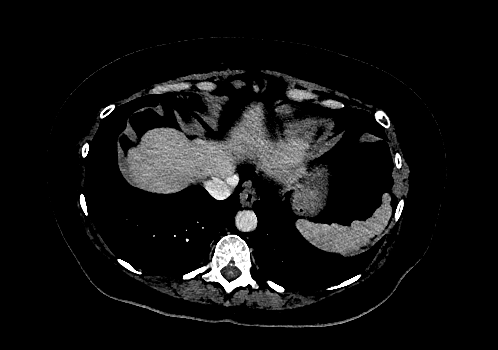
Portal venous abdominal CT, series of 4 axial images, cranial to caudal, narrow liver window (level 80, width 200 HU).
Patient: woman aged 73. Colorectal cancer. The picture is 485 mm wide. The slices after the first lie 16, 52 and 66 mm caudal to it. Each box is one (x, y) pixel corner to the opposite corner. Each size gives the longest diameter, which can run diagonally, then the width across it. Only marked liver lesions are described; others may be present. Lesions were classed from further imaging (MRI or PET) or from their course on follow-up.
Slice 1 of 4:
No liver lesion is outlined on this slice. Liver attenuation is about 90 HU.
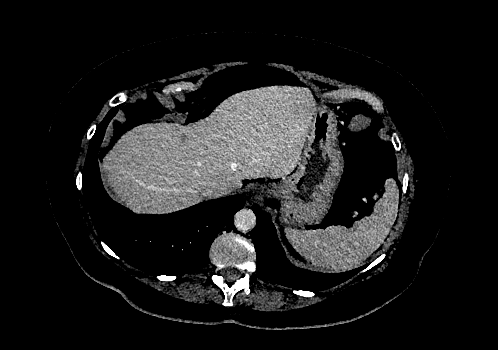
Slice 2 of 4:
This slice shows a hypoattenuating lesion of about 9 x 6 mm in the liver. It is under 1 cm, too small to characterize on CT. It lies within (181, 134) to (186, 142).
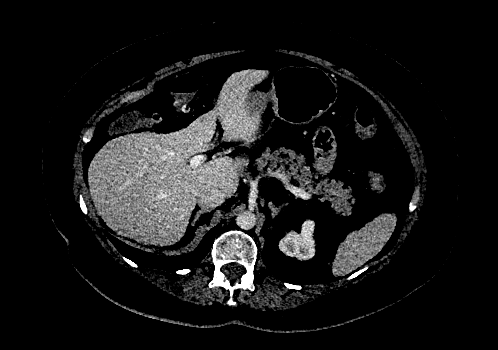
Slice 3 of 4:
No liver lesion is outlined on this slice. Liver attenuation is about 95 HU.
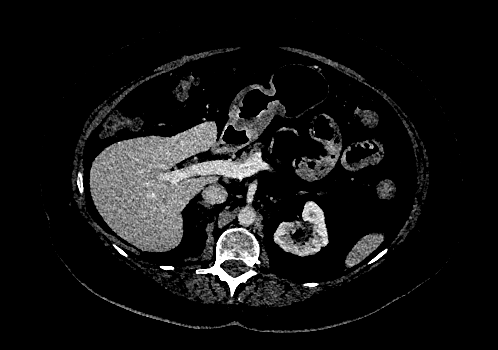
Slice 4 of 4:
No liver lesion is outlined on this slice. Liver attenuation is about 90 HU.
Conclusion: One liver lesion is marked in the scan.
Outcome: It was classed as benign on MRI, PET or follow-up.